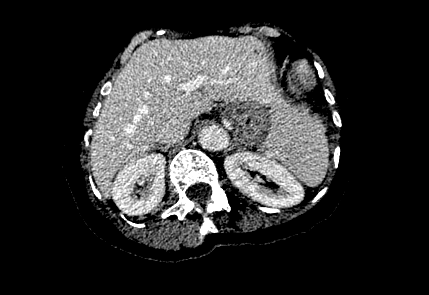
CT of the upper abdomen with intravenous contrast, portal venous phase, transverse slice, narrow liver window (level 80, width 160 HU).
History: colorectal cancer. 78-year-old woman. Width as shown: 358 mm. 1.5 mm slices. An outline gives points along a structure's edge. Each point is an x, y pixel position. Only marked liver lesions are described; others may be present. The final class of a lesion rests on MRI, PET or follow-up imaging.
{"findings": "There is a hypoattenuating lesion in the left liver lobe, measuring about 0.7 x 0.5 cm.", "appearance": "It is too small to characterize.", "position": "Its outline runs through (255, 48) (259, 51) (258, 56) (253, 53).", "impression": "Hypoattenuating lesion in the left liver lobe, up to 0.7 cm here.", "outcome": "On further imaging or long-term follow-up, it proved benign."}